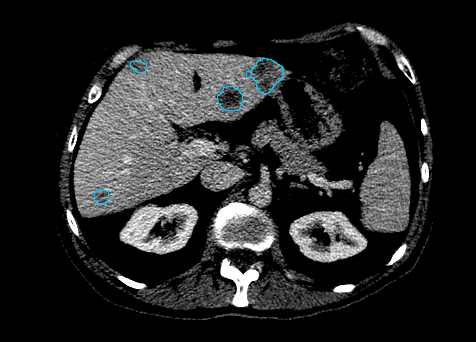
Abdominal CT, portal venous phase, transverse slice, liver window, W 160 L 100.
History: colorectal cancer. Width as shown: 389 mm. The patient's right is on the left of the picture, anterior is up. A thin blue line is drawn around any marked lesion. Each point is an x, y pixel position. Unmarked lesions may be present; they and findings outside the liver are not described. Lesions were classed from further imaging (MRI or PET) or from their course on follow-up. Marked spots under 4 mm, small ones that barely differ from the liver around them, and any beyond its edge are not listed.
At least four marked liver lesions are seen on this slice. (1) Round hypoattenuating lesion, 28 x 27 mm, in the left hepatic lobe, subcapsular, at (266, 73). (2) Hypoattenuating lesion, 19 x 19 mm, about 50 HU, in the left lobe, at (230, 99). (3) Hypoattenuating lesion, 9 mm, in the right lobe, at (101, 196). (4) Oval hypoattenuating focal lesion, 11 x 6 mm, in the liver, with the slice passing through its inferior margin, at (138, 66). Lesion 1 measures about 65 HU relative to about 95 HU in the background liver. MRI, PET or follow-up imaging showed all of them to be benign.